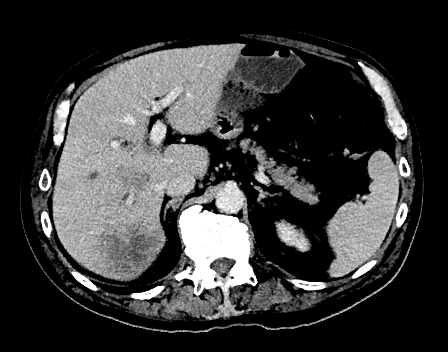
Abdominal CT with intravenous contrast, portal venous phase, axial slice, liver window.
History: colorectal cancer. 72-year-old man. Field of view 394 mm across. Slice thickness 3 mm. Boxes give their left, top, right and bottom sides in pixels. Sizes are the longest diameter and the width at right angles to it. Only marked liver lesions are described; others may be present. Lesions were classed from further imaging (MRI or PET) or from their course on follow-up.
FINDINGS: This slice shows two marked areas that are joined on neighboring slices. (1) Hypoattenuating mass, 5.1 x 4.6 cm, in the right lobe, posteriorly, with the slice passing through its inferior margin, within left=103, top=226, right=157, bottom=277. (2) 2.9 x 2.1 cm mildly hypoattenuating focal lesion in the right liver lobe, about 55 HU, with the slice passing through its inferior margin, within left=119, top=168, right=150, bottom=191. Part 1 measures about 40 HU relative to about 65 HU in the background liver.
Final class: Malignant.